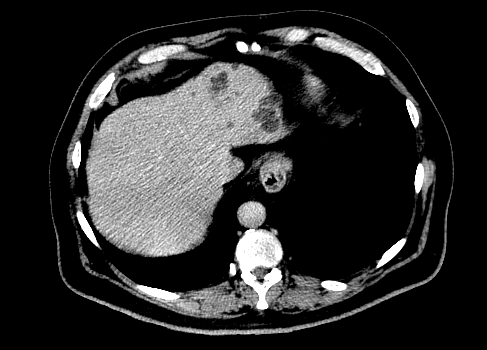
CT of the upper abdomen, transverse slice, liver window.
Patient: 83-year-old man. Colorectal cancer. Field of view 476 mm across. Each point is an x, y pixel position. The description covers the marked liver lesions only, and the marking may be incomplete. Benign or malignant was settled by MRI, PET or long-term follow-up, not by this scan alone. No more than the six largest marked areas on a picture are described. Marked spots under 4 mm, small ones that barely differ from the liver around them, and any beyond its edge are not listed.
FINDINGS: At least five marked liver lesions are seen on this slice. (1) Hypoattenuating mass, 39 by 31 mm, in the left hepatic lobe, at (267, 102). (2) 29 by 20 mm hypoattenuating lesion in the liver, about 15 HU, at (219, 83). (3) 7 mm hypoattenuating lesion in the left liver lobe, subcapsular, at (235, 66). (4) Hypoattenuating focal lesion, 6 by 4 mm, in the liver, at (194, 92). (5) 5 mm hypoattenuating lesion in the left lobe, at (230, 125). Lesions 3, 4 and 5 are too small to characterize on this CT alone. Lesion 1 has about 55 HU lower attenuation than the background liver (10 versus 65 HU). It is well circumscribed.
Summary: Multiple liver lesions, up to 39 mm here. All are hypoattenuating to the liver.
Outcome: MRI, PET or follow-up imaging showed all of them to be benign.